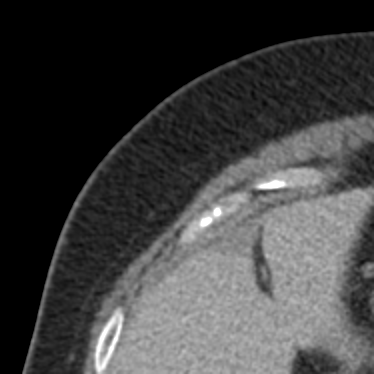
CT of the liver, portal venous phase, magnified axial image, abdominal window (level 40, width 400 HU).
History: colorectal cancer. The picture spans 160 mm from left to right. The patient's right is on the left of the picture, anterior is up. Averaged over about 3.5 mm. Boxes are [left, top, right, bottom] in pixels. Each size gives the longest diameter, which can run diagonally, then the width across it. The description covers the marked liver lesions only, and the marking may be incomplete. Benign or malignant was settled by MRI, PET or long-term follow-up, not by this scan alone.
There is a hypoattenuating focal lesion in the liver, measuring about 2.2 x 1.2 cm. Its attenuation is about 50 HU; the background liver is about 80 HU. Position: [216, 220, 259, 253]. MRI, PET or follow-up imaging showed it to be malignant.